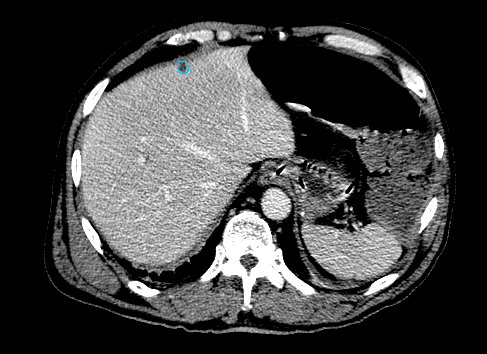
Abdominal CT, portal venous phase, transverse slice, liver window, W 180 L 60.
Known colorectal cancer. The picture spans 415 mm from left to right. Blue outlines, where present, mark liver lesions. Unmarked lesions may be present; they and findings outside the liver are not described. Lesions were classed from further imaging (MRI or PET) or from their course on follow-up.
Liver: This slice shows a hypoattenuating lesion of about 8 by 6 mm in the liver.
Impression: Hypoattenuating lesion in the liver, 8 mm on this slice.
Result of further work-up: Benign.